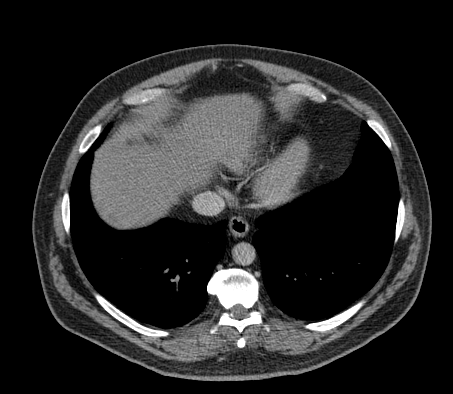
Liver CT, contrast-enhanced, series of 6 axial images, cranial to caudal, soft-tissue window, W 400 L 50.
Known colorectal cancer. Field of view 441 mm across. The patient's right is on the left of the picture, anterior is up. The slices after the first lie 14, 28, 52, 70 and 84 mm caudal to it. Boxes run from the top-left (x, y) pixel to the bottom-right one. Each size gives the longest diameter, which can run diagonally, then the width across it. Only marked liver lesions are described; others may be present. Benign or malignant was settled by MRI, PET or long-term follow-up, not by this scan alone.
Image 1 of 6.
No focal lesion was marked in the liver shown. The liver measures about 55 HU.
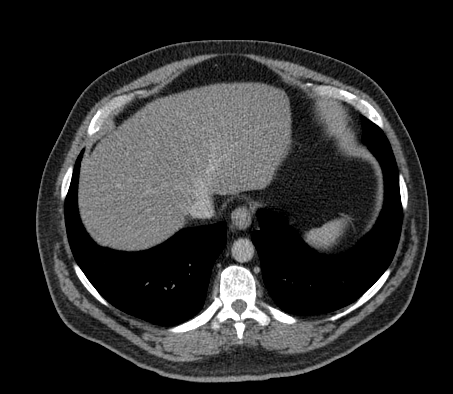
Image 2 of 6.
No liver lesion is outlined on this slice. Liver attenuation is about 55 HU.
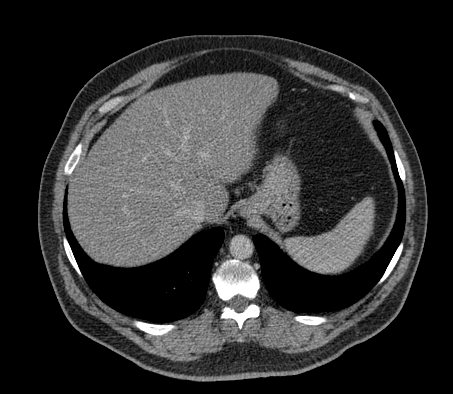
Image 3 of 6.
No liver lesion is outlined on this slice. Liver attenuation is about 55 HU.
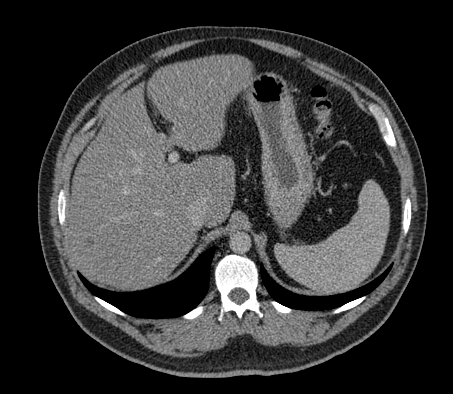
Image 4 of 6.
Hypoattenuating lesion in the right liver lobe, posteriorly, about 14 x 10 mm. It has about 25 HU lower attenuation than the background liver (25 versus 50 HU). Its bounding box is (84, 234) to (95, 247).
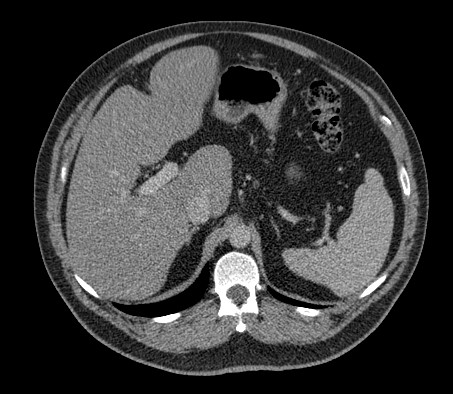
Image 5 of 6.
No liver lesion is outlined on this slice. The liver measures about 55 HU.
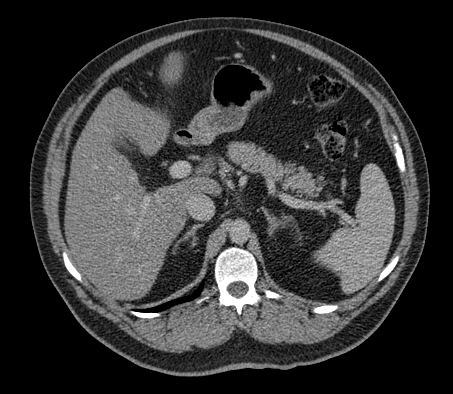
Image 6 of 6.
No liver lesion is outlined on this slice. Liver attenuation is about 55 HU.
IMPRESSION: The scan shows one marked liver lesion in the right lobe. Over all its slices, it spans 12 mm transverse, 15 mm anteroposterior and 8 mm craniocaudal, volume about 0.66 mL.
Outcome: It was classed as benign on MRI, PET or follow-up.